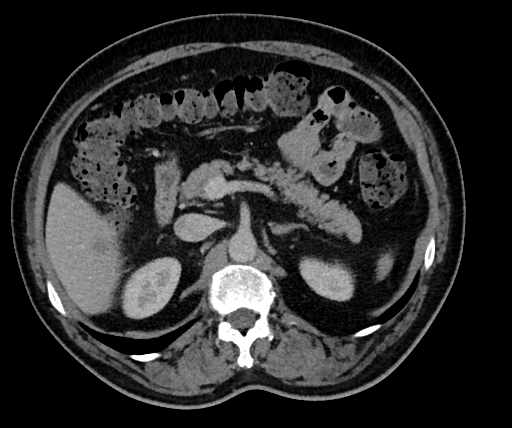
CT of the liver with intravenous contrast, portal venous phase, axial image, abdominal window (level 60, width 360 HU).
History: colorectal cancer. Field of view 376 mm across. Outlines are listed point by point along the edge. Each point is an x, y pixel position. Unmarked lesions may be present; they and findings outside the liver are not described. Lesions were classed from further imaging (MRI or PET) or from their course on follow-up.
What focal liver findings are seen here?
Hypoattenuating lesion in the right liver lobe, in its inferior part, about 11 x 9 mm. This slice passes through the inferior margin of the lesion.
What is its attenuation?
It measures about 50 HU relative to about 75 HU in the background liver.
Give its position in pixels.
Outline: 98,240 103,240 108,244 108,247 105,251 98,251 94,246 95,242.
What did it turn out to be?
On further imaging or long-term follow-up, it proved malignant.